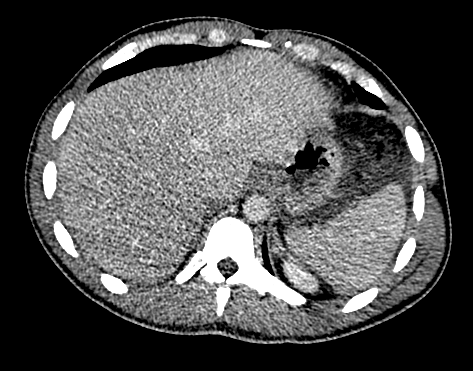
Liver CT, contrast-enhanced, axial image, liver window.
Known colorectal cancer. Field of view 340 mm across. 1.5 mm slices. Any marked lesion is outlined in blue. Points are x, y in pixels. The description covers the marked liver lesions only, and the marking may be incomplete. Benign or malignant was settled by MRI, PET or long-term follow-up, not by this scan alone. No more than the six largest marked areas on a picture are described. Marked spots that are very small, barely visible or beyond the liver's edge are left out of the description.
FINDINGS: No focal lesion was marked in the liver shown. The liver measures about 90 HU.